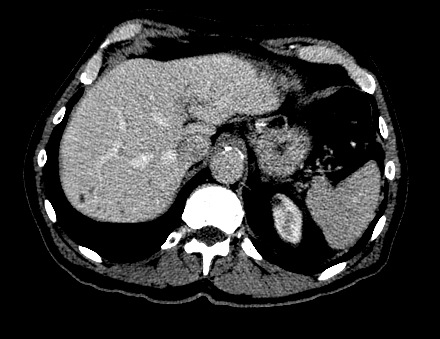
CT abdomen with intravenous contrast, portal venous phase, transverse slice, liver window.
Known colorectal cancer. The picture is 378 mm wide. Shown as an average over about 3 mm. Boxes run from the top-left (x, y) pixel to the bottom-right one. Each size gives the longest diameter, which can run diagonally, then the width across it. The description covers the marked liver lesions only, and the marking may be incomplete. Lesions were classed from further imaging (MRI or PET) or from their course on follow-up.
This slice shows a hypoattenuating focal lesion of about 0.8 cm in the right lobe. It is under 1 cm, too small to characterize on CT. Position: (78, 194) to (85, 202). On further imaging or long-term follow-up, it proved benign.